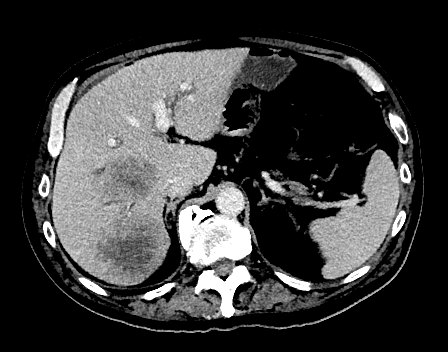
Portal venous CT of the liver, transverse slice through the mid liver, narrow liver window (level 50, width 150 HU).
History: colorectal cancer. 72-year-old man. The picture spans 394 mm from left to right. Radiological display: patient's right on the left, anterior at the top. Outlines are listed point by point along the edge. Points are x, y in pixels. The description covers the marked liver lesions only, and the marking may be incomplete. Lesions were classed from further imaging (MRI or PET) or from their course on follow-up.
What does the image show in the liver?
One marked liver lesion is cut in two separate parts on this slice. (1) Heterogeneous lesion, 68 x 53 mm, in the right hepatic lobe, outline 147,215 151,215 154,222 159,226 163,233 164,246 161,255 151,268 134,280 119,281 110,279 106,275 106,271 102,267 98,267 93,260 96,251 102,241 103,236 106,231 117,221 123,219 139,220 144,218. (2) Rounded mildly hypoattenuating lesion, 52 x 47 mm, mainly in the right lobe, outline 125,153 136,154 151,158 159,166 159,171 151,193 145,200 141,202 137,203 132,201 125,193 118,198 113,197 105,190 104,187 107,179 107,171 104,168 106,161 112,157.
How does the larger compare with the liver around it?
Most of part 1 measures between 30 and 60 HU, relative to about 70 HU in the background liver.
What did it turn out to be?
The lesion proved malignant.